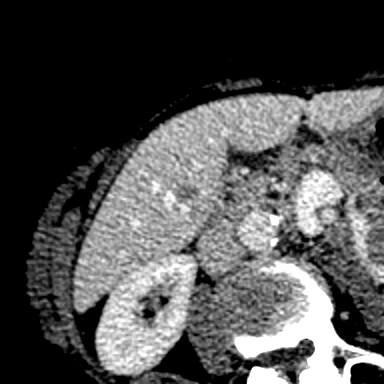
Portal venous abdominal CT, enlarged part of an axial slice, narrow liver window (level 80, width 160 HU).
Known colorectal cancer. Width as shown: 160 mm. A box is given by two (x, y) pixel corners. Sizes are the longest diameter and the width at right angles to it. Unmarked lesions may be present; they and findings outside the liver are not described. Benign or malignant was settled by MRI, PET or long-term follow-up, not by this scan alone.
- Findings: A hypoattenuating lesion is seen in the liver; it measures about 1.0 x 0.9 cm on this slice.
- Appearance: It has about 35 HU lower attenuation than the background liver (70 versus 105 HU).
- Position: Its bounding box is (174, 180)-(199, 201).
- Impression: Hypoattenuating lesion of 1.0 cm in the liver.
- Outcome: It proved malignant.